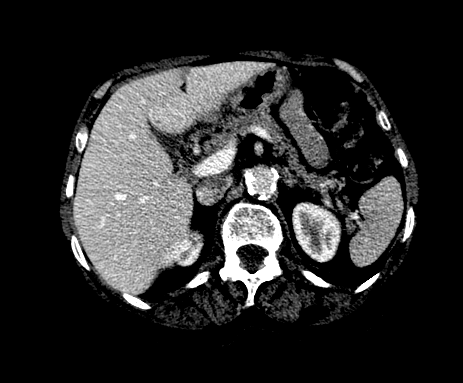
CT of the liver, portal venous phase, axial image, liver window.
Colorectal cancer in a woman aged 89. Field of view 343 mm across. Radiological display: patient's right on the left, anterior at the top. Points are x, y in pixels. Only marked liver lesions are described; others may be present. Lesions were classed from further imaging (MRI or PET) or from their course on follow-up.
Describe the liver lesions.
There is a hypoattenuating lesion in the liver, measuring about 4 mm.
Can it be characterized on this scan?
It is too small to characterize.
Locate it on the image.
Location on the image: (158, 121).
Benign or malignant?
On further imaging or long-term follow-up, it proved benign.